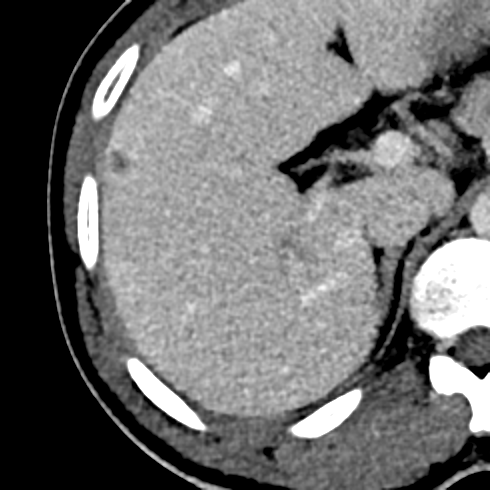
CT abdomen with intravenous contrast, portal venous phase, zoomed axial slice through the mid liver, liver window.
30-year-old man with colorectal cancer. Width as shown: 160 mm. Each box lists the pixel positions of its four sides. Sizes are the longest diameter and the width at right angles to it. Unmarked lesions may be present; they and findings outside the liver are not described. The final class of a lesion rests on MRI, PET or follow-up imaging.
Description: Two focal liver lesions are marked on this slice. (1) Hypoattenuating focal lesion, 0.7 x 0.5 cm, in the right lobe, within left=112, top=152, right=127, bottom=173. (2) 0.8 x 0.4 cm hypoattenuating lesion in the right liver lobe, with the slice passing through its inferior margin, within left=282, top=238, right=301, bottom=255. Lesion 1 is too small to characterize on this CT alone.
Summary: Two liver lesions in the right lobe, the larger 0.8 cm on this slice.
Outcome: Both were classed as benign on MRI, PET or follow-up.